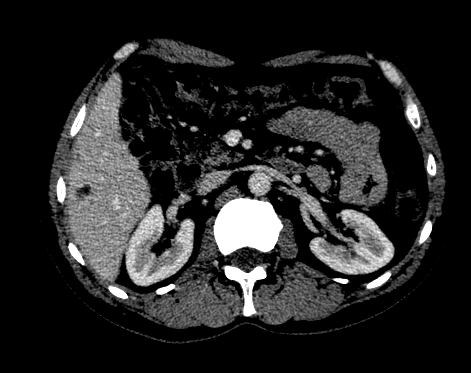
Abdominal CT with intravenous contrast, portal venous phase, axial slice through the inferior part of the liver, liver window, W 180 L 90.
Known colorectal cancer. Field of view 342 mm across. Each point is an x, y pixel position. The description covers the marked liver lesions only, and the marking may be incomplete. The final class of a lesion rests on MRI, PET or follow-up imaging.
Findings: An ovoid hypoattenuating focal lesion is seen in the right hepatic lobe, in its inferior part; it measures about 13 x 9 mm on this slice. Its attenuation is about 30 HU; the background liver is about 95 HU. It is well circumscribed. Position: (82, 193).
IMPRESSION: Ovoid hypoattenuating focal lesion in the right hepatic lobe, 13 mm on this slice.
Final class: It proved benign.